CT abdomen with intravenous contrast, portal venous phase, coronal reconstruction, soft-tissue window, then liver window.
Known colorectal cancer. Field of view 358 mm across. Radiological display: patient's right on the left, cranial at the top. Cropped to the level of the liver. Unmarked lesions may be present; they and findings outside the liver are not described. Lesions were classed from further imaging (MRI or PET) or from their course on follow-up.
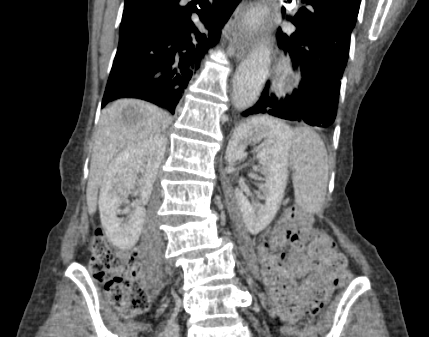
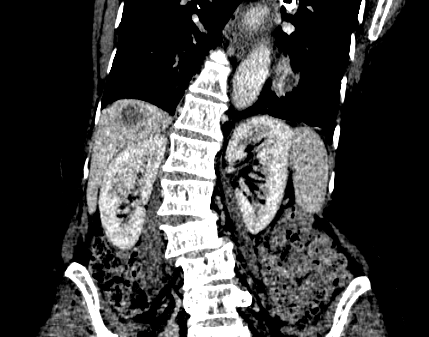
A round hypoattenuating focal lesion is seen in the right hepatic lobe; it measures about 1.9 x 1.7 cm on this plane. This is a plane through the anterior margin of the lesion. It has about 40 HU lower attenuation than the background liver (60 versus 100 HU). On further imaging or long-term follow-up, it proved malignant.